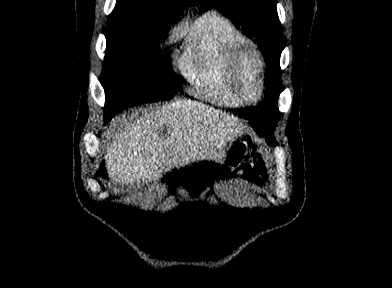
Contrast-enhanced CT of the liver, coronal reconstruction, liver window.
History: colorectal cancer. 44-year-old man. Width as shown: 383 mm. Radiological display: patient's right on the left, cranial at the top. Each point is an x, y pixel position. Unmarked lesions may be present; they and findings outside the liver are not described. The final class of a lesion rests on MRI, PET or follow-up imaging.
Liver: This plane shows a round hypoattenuating lesion of about 12 by 12 mm in the left hepatic lobe. It measures about 65 HU relative to about 95 HU in the background liver. Location on the image: (163, 131).
Impression: Round hypoattenuating lesion of 12 mm in the left hepatic lobe.
Outcome: MRI, PET or follow-up imaging showed it to be malignant.